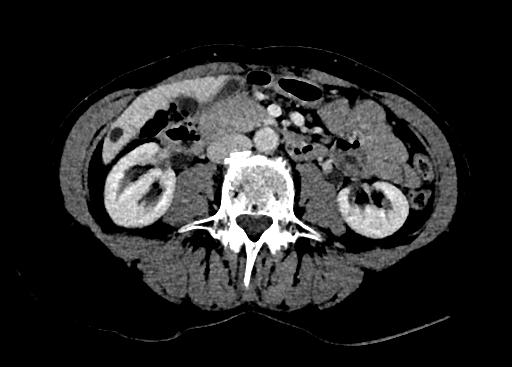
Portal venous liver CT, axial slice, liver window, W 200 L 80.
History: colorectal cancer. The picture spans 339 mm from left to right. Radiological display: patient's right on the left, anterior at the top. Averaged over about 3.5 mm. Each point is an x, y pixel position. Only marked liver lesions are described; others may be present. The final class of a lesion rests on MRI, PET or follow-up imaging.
{"findings": "This slice shows two marked liver lesions. (1) 14 by 11 mm ovoid markedly hypoattenuating lesion in the liver, subcapsular, at (187, 103). (2) 10 by 8 mm markedly hypoattenuating lesion in the right hepatic lobe, in its inferior part, about 10 HU, at (116, 134).", "appearance": "Lesion 1's attenuation is about 10 HU; the adjacent liver is about 110 HU.", "impression": "Two liver lesions, the larger 14 mm on this slice.", "outcome": "Both were classed as benign on MRI, PET or follow-up."}